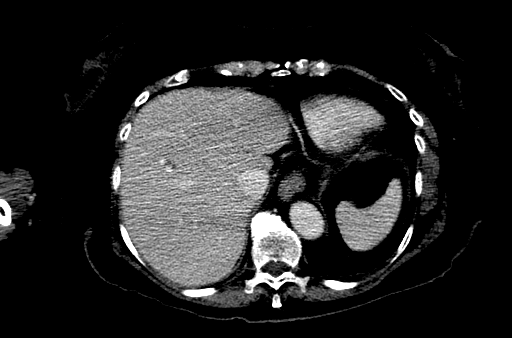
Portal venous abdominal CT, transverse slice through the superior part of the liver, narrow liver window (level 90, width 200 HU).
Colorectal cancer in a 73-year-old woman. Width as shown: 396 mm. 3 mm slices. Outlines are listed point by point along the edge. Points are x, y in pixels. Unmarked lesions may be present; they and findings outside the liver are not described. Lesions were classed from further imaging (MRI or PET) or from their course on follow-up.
Description: No focal liver lesion is marked on this slice. The liver measures about 105 HU.